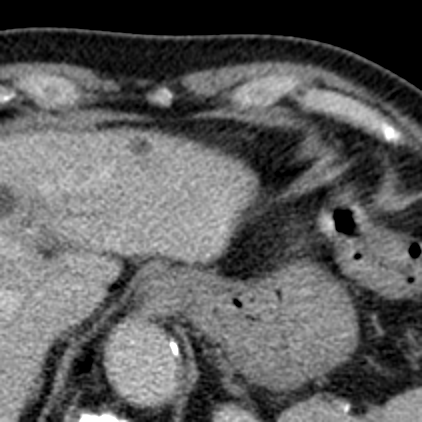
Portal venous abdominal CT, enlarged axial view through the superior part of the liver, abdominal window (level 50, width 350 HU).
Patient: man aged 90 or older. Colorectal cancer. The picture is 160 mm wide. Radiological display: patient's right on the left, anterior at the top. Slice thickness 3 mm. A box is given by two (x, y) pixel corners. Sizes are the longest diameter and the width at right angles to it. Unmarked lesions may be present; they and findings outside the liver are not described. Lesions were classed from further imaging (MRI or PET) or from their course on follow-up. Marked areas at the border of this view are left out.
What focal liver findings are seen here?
There is a hypoattenuating focal lesion in the left lobe, subcapsular, measuring about 11 by 9 mm.
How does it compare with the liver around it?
It measures about 25 HU relative to about 90 HU in the background liver. It is well circumscribed.
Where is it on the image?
Position: (124, 134)-(153, 157).
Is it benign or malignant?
MRI, PET or follow-up imaging showed it to be benign.